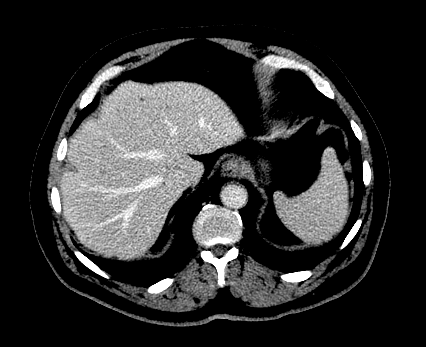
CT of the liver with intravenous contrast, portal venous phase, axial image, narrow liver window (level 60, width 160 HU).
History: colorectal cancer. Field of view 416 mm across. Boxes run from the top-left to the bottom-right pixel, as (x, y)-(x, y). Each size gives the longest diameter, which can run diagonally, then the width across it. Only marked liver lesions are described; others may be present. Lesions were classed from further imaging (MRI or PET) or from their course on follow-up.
Liver: There is a hypoattenuating lesion in the liver, measuring about 6 mm. It is too small to characterize. Position: (139, 97)-(144, 102).
Summary: Hypoattenuating lesion in the liver, up to 6 mm here.
Outcome: It was classed as benign on MRI, PET or follow-up.